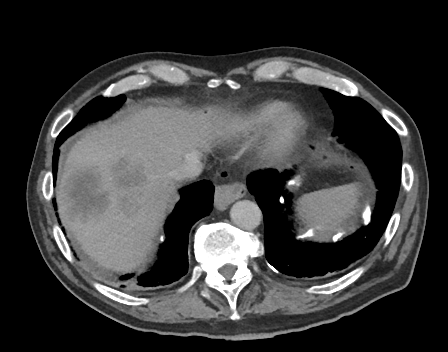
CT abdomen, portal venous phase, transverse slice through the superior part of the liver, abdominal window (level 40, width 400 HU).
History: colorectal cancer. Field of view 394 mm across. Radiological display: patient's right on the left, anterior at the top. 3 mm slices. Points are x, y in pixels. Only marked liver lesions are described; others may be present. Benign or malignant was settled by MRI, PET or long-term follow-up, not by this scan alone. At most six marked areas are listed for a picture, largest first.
Description: This slice shows two marked areas that are joined on neighboring slices. (1) Heterogeneous mass lesion, 52 by 45 mm, in the right liver lobe, at (87, 202). (2) Hypoattenuating lesion, 54 by 34 mm, in the right liver lobe, at (125, 174). Part 1 measures mostly 20 to 50 HU, relative to about 75 HU in the background liver.
Final class: Malignant.